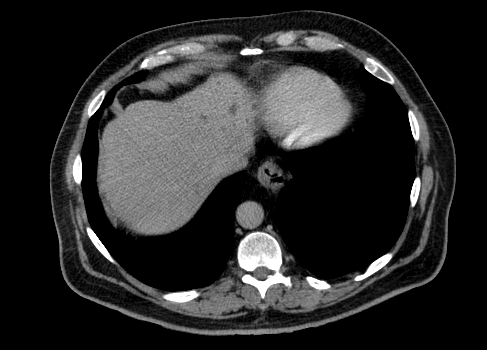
Liver CT, three planes through one lesion, abdominal window (level 50, width 350 HU).
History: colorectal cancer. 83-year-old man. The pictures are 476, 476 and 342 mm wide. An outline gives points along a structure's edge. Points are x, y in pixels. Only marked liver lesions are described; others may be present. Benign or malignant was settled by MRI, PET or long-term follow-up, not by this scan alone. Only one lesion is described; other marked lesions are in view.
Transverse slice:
This slice shows a markedly hypoattenuating lesion of about 12 by 10 mm in the left lobe. It measures about 15 HU relative to about 70 HU in the background liver. Its outline runs through (231, 104) (234, 104) (237, 106) (235, 114) (233, 116) (230, 115) (227, 112) (227, 109).
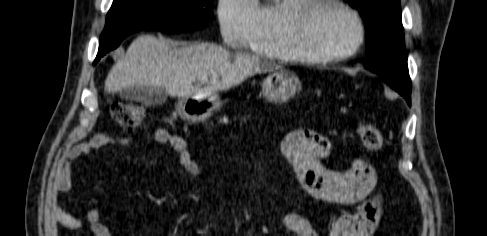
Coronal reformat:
13 by 9 mm. Outline: (230, 51) (234, 51) (236, 55) (237, 58) (235, 59) (234, 62) (227, 62) (228, 61) (227, 56).
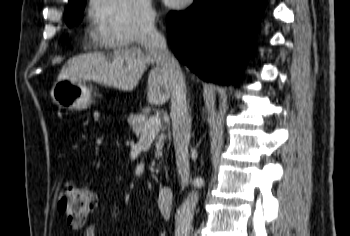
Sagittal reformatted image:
12 by 11 mm. Its edge follows (106, 51) (112, 51) (114, 53) (115, 56) (112, 62) (106, 62) (104, 58) (104, 53).
Conclusion: Over all its slices, the lesion spans 12 mm transverse, 16 mm anteroposterior and 12 mm craniocaudal, volume about 0.83 mL.
Outcome: It was classed as benign on MRI, PET or follow-up.